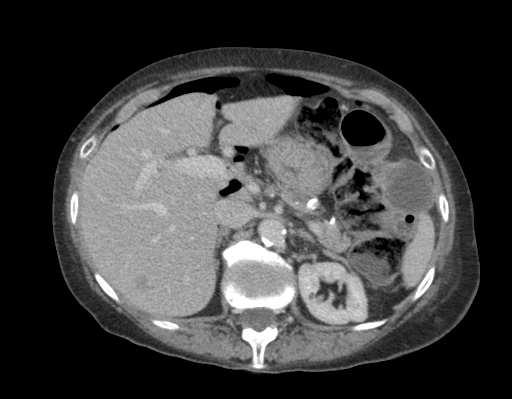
Portal venous abdominal CT, axial image, soft-tissue window, W 400 L 40.
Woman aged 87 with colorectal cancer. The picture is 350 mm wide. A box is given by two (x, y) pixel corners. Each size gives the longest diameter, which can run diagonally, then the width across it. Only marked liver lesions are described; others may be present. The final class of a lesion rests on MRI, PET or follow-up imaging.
{"findings": "There is a rounded hypoattenuating lesion in the right liver lobe, measuring about 10 x 9 mm.", "appearance": "Its attenuation is about 65 HU; the background liver is about 95 HU.", "position": "(135, 277)-(148, 290).", "impression": "Rounded hypoattenuating lesion in the right liver lobe, 10 mm on this slice.", "outcome": "Malignant lesion."}